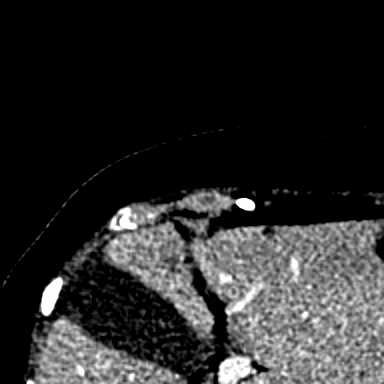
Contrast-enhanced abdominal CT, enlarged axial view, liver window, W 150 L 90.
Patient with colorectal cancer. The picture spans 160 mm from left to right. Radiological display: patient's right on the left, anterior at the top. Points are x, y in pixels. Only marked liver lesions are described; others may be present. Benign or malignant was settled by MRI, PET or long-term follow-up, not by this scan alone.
FINDINGS: This slice shows two marked liver lesions. (1) Hypoattenuating lesion, 10 x 7 mm, in the liver, at (170, 264). (2) 7 mm hypoattenuating lesion in the left lobe, subcapsular, at (266, 230). Lesion 2 is under 1 cm, too small to characterize on CT.
Impression: Two liver lesions, the larger 10 mm on this slice.
Outcome: Both were classed as benign on MRI, PET or follow-up.